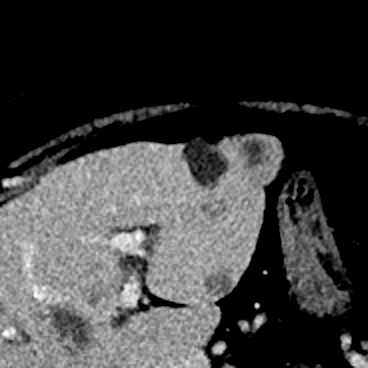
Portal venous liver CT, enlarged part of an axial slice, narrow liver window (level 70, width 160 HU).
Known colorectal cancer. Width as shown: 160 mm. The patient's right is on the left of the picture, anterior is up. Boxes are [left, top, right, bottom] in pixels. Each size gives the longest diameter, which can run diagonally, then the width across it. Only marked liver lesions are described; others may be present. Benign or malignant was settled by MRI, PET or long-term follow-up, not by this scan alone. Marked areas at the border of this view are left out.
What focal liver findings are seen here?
This slice shows at least four marked liver lesions. (1) Markedly hypoattenuating lesion, 22 x 17 mm, in the left hepatic lobe, subcapsular, within [184, 138, 227, 185]. (2) 22 x 14 mm ovoid hypoattenuating lesion in the liver, about 40 HU, within [50, 306, 91, 347]. (3) 13 x 12 mm rounded hypoattenuating lesion in the left hepatic lobe, about 35 HU, within [240, 140, 267, 167]. (4) 11 x 10 mm round hypoattenuating lesion in the left lobe, subcapsular, about 55 HU, within [208, 274, 231, 295].
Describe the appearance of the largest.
Lesion 1 measures about 15 HU relative to about 85 HU in the background liver. Its margin is well defined.
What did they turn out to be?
Lesions 3 and 4 were malignant; lesions 1 and 2 were benign.